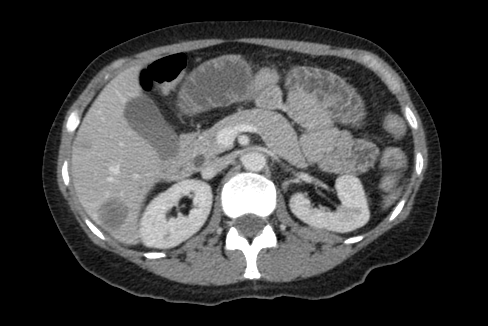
CT of the upper abdomen, portal venous phase, axial, coronal and sagittal views through a lesion, soft-tissue window.
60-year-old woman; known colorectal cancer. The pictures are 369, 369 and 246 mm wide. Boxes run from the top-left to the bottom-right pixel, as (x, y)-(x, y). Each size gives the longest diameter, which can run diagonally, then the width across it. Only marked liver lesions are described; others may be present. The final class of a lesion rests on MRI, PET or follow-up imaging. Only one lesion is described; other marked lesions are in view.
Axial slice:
There is a hypoattenuating lesion in the right hepatic lobe, posteriorly, measuring about 26 by 24 mm. It has about 60 HU lower attenuation than the background liver (45 versus 105 HU). Position: (99, 199)-(129, 231).
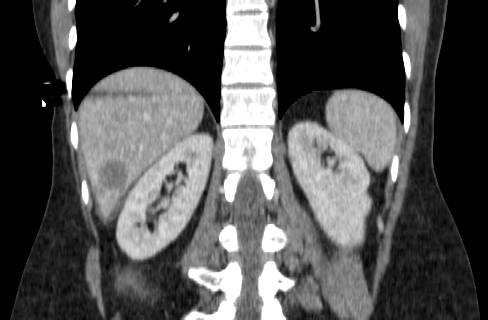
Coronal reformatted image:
25 by 23 mm. Location on the image: (99, 159)-(128, 190).
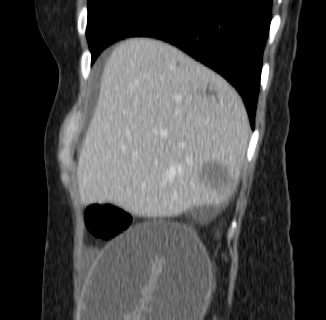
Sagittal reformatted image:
29 by 25 mm. It lies within (198, 159)-(233, 192).
Conclusion: Over all its slices, the lesion spans 23 mm transverse, 27 mm anteroposterior and 26 mm craniocaudal, volume about 7.1 mL.
Outcome: It was classed as malignant on MRI, PET or follow-up.